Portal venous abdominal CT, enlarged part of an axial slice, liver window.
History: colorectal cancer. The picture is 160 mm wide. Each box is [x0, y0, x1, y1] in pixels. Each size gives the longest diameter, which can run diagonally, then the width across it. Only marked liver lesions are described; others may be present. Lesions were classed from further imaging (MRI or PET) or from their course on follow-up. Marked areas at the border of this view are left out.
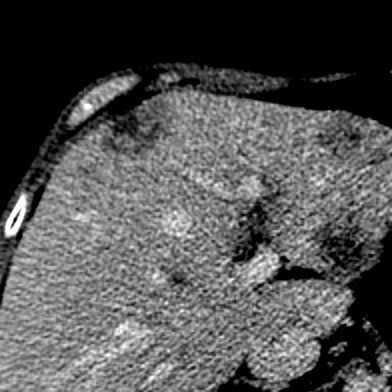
{"findings": "This slice shows at least three marked liver lesions. (1) 28 by 26 mm round hypoattenuating lesion in the left hepatic lobe, within [314, 218, 375, 283]. (2) Ovoid heterogeneous focal lesion, 30 by 20 mm, mostly 40 to 80 HU, in the liver, subcapsular, within [104, 104, 169, 153]. (3) 19 by 18 mm hypoattenuating focal lesion in the left hepatic lobe, about 70 HU, within [318, 114, 367, 163].", "appearance": "Lesion 1 measures about 50 HU relative to about 95 HU in the background liver.", "impression": "Multiple liver lesions, up to 30 mm here.", "outcome": "MRI, PET or follow-up imaging showed all of them to be benign."}